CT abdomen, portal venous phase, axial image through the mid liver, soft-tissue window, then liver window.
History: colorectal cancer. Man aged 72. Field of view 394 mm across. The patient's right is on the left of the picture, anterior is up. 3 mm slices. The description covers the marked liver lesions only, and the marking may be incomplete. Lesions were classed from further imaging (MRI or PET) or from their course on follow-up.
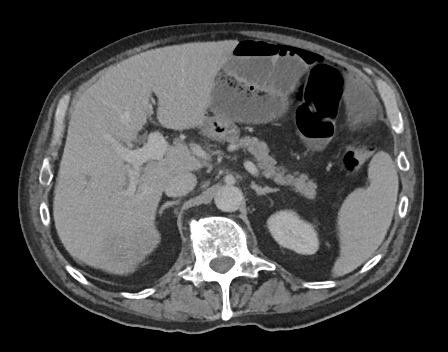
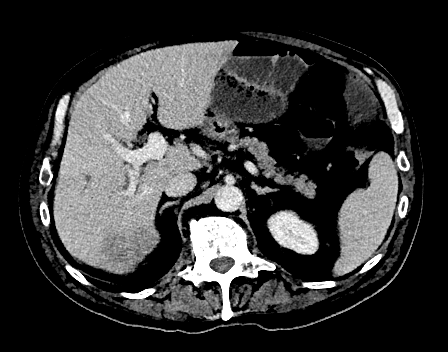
Findings: There is a mildly hypoattenuating mass in the right hepatic lobe, posteriorly, measuring about 53 by 32 mm. This is a slice through the inferior margin of the lesion. Its attenuation is about 55 HU; the background liver is about 70 HU.
IMPRESSION: Mildly hypoattenuating mass of 53 mm in the right hepatic lobe.
Outcome: Malignant lesion.